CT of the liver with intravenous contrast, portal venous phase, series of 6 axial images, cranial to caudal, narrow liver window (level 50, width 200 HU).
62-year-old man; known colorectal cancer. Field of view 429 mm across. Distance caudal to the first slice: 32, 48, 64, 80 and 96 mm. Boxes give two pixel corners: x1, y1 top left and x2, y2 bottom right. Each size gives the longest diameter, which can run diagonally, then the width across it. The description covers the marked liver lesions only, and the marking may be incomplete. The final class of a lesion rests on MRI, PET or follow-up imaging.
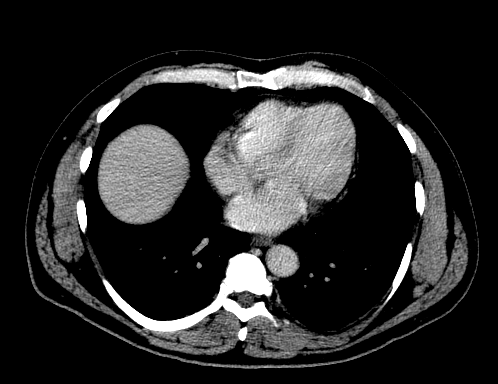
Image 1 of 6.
No focal lesion was marked in the liver shown.
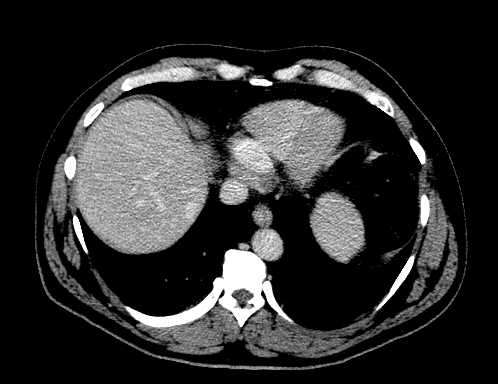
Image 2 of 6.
No focal lesion was marked in the liver shown.
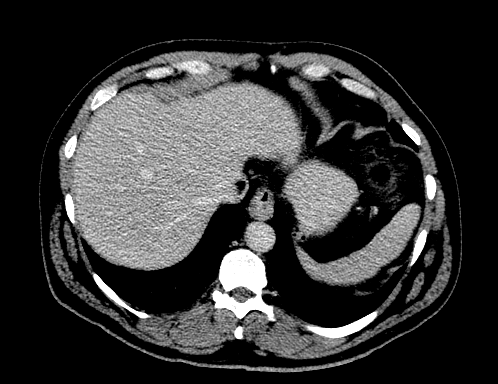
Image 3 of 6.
No liver lesion is outlined on this slice.
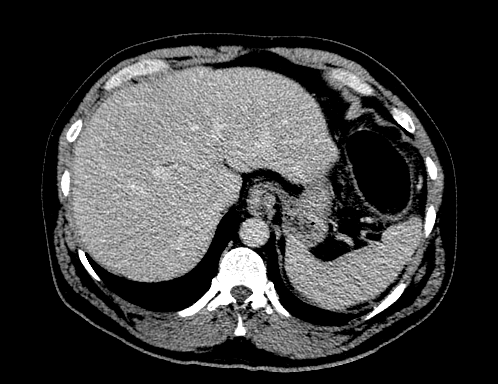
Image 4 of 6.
No liver lesion is outlined on this slice.
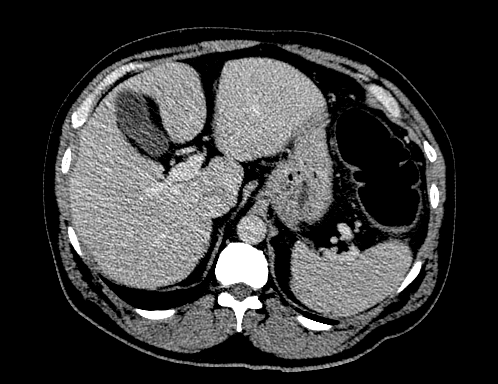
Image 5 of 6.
No focal liver lesion is marked on this slice.
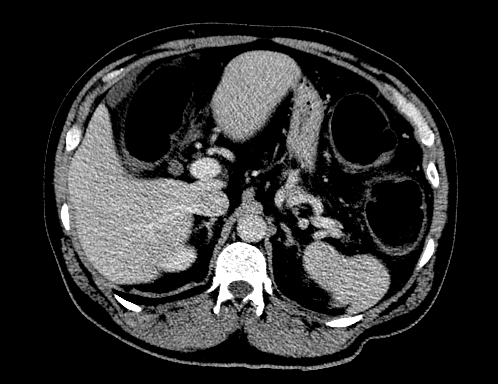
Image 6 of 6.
No focal lesion was marked in the liver shown.
Conclusion: No focal liver lesion, benign or malignant, was marked in this scan.